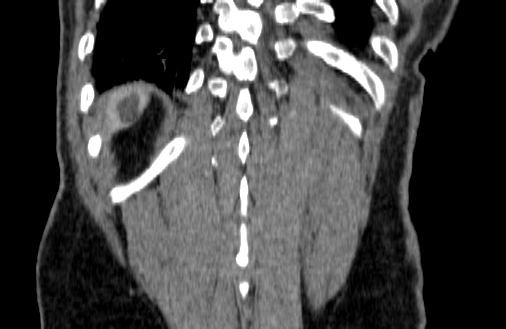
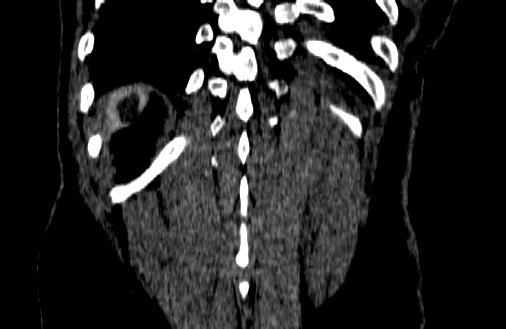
Liver CT with intravenous contrast, portal venous phase, coronal reconstruction, soft-tissue window, then liver window.
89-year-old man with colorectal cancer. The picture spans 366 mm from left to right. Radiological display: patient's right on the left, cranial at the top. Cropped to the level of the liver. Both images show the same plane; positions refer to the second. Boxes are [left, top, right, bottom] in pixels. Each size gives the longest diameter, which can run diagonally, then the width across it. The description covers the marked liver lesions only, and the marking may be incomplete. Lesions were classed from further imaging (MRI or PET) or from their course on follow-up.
Description: This plane shows a lesion of about 26 x 19 mm in the right liver lobe, subcapsular. It lies within [117, 91, 140, 124].
Conclusion: Lesion of 26 mm in the right liver lobe.
Outcome: Benign.